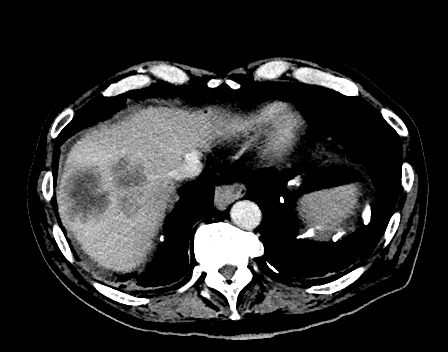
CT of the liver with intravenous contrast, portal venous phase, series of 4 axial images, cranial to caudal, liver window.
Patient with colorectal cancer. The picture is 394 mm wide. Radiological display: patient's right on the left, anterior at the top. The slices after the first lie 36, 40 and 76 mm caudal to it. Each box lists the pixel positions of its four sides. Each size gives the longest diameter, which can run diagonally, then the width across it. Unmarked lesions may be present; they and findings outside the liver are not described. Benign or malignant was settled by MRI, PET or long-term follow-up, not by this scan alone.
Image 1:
One marked liver lesion is cut in two separate parts on this slice. (1) Heterogeneous lesion, 5.2 x 4.5 cm, in the right hepatic lobe, within left=65, top=167, right=112, bottom=222. (2) 5.4 x 3.4 cm hypoattenuating lesion in the right liver lobe, within left=110, top=156, right=148, bottom=216. Part 1 measures mostly 20 to 50 HU, relative to about 75 HU in the background liver.
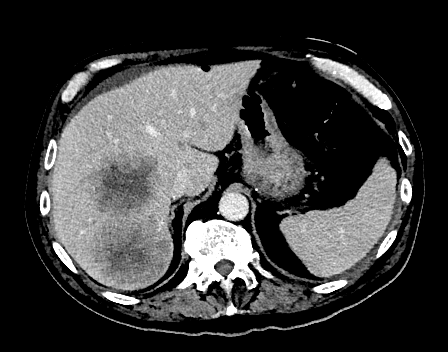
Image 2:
This slice shows three marked areas in the liver. Areas 1 and 2 join outside this slice. (1) Rounded heterogeneous mass lesion, 6.8 x 5.7 cm, in the right hepatic lobe, within left=93, top=215, right=168, bottom=281. (2) 6.9 x 5.5 cm heterogeneous mass in the right hepatic lobe, mostly 25 to 60 HU, within left=82, top=155, right=157, bottom=217. (3) 1.2 x 0.8 cm oval mildly hypoattenuating lesion in the left hepatic lobe, within left=198, top=120, right=209, bottom=130. Most of area 1 measures between 35 and 60 HU, relative to about 70 HU in the background liver.
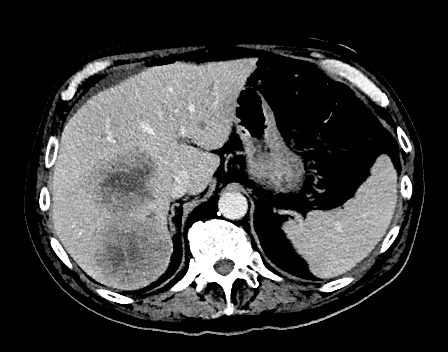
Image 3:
This slice shows two marked liver lesions. (1) Heterogeneous mass lesion, 12.3 x 8.5 cm, mainly in the right lobe, within left=84, top=147, right=169, bottom=284. (2) 0.8 cm hypoattenuating lesion in the left liver lobe, within left=198, top=121, right=206, bottom=128. Most of lesion 1 measures between 30 and 60 HU, relative to about 75 HU in the background liver.
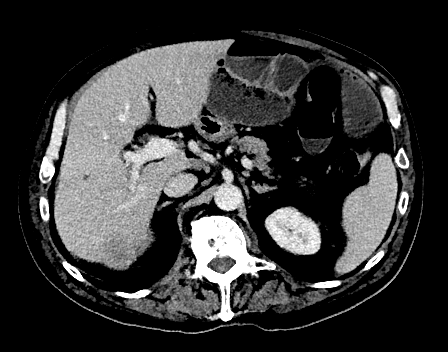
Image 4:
This slice shows a round mildly hypoattenuating lesion of about 3.0 x 2.5 cm in the right hepatic lobe, posteriorly. This is a slice through the inferior margin of the lesion. It has about 15 HU lower attenuation than the background liver (55 versus 70 HU). Position: left=99, top=236, right=130, bottom=265.
IMPRESSION: Liver lesions in both lobes, in part merging with one another. Over all slices, the largest connected area is 9.8 x 12.6 x 10.4 cm in extent (transverse x anteroposterior x craniocaudal), about 330 mL.
Outcome: Both were classed as malignant on MRI, PET or follow-up.